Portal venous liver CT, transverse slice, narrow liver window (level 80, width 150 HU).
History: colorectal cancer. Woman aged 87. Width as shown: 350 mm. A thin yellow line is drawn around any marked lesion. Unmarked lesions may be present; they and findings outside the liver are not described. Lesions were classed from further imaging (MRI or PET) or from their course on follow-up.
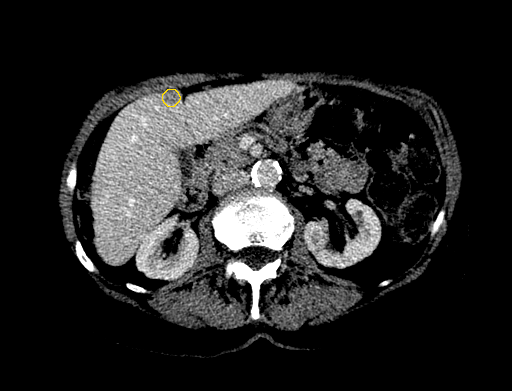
A mildly hypoattenuating lesion is seen in the liver; it measures about 9 mm on this slice. It proved to be benign.